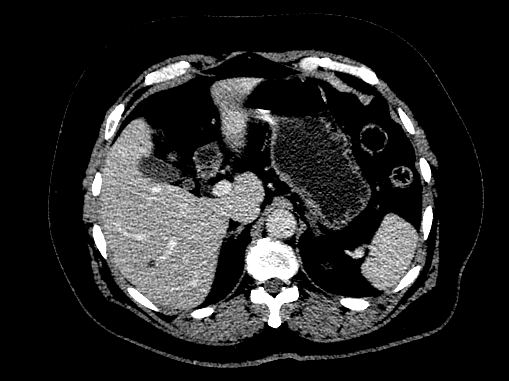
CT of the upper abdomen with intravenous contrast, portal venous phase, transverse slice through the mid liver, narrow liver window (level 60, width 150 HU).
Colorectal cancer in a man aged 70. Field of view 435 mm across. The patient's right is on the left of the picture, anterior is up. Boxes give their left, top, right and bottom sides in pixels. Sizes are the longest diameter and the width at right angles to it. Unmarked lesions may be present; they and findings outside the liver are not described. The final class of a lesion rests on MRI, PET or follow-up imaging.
Findings: Hypoattenuating focal lesion in the right liver lobe, posteriorly, about 8 mm. This slice passes through the superior margin of the lesion. It lies within left=147, top=259, right=155, bottom=267.
Summary: Hypoattenuating focal lesion of 8 mm in the right liver lobe.
Final classification: Benign lesion.